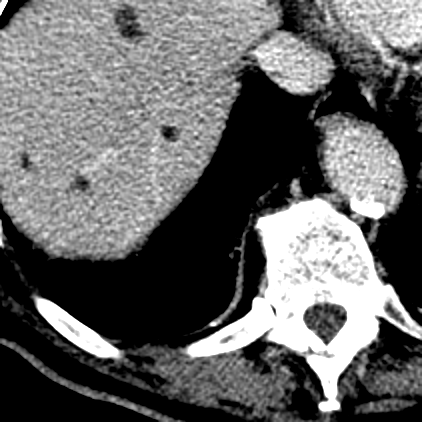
CT of the upper abdomen with intravenous contrast, portal venous phase, enlarged part of an axial slice, narrow liver window (level 70, width 150 HU).
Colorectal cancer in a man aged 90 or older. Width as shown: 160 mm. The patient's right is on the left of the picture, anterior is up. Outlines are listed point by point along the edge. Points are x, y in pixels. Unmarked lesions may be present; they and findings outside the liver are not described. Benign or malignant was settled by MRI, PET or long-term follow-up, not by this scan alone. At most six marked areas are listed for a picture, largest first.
{"findings": "Four focal liver lesions are marked on this slice. (1) Hypoattenuating lesion, 16 by 10 mm, in the right lobe, near the hepatic dome, outline 122,2 135,10 145,28 141,41 124,41 118,33 114,18. (2) 8 by 6 mm hypoattenuating lesion in the right hepatic lobe, near the hepatic dome, outline 164,122 171,122 181,130 181,135 175,141 162,133. (3) 8 mm hypoattenuating lesion in the right lobe, near the hepatic dome, outline 80,176 85,176 91,182 87,193 72,189 72,180. (4) 6 by 3 mm hypoattenuating lesion in the right liver lobe, near the hepatic dome, outline 22,154 27,154 29,158 27,169 22,167. Lesions 2 and 4 are too small to characterize.", "appearance": "Lesion 1 measures about 30 HU relative to about 85 HU in the background liver. It is well defined.", "impression": "Four liver lesions in the right lobe, the largest 16 mm on this slice. All are hypoattenuating to the liver.", "outcome": "All of them proved benign."}